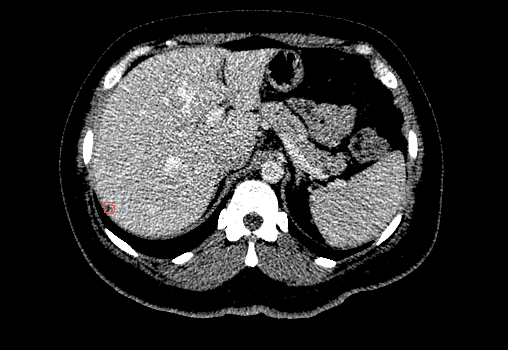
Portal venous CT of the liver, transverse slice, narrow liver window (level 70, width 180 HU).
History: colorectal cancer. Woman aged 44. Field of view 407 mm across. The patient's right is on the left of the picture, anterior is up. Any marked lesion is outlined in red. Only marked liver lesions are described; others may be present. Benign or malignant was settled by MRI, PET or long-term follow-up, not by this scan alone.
Liver: A hypoattenuating focal lesion is seen in the right liver lobe, subcapsular; it measures about 0.7 x 0.5 cm on this slice. It is too small to characterize on this CT alone.
Impression: Hypoattenuating focal lesion in the right liver lobe, 0.7 cm on this slice.
Outcome: On further imaging or long-term follow-up, it proved benign.